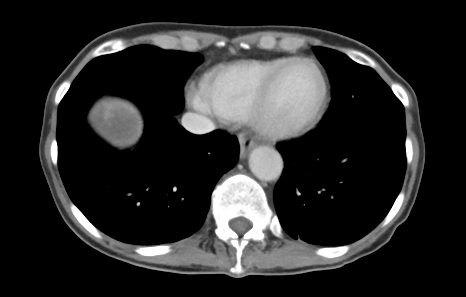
Abdominal CT, portal venous phase, axial image, abdominal window (level 40, width 400 HU).
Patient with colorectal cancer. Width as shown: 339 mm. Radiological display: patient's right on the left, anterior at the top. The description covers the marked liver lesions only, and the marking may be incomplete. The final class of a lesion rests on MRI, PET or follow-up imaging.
Findings: This slice shows an oval hypoattenuating mass lesion of about 36 x 25 mm in the right liver lobe, subcapsular. This is a slice through the superior margin of the lesion. It measures about 25 HU relative to about 120 HU in the background liver.
Conclusion: Oval hypoattenuating mass lesion in the right liver lobe, up to 36 mm here.
Final classification: Malignant lesion.